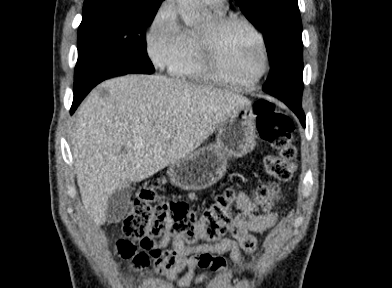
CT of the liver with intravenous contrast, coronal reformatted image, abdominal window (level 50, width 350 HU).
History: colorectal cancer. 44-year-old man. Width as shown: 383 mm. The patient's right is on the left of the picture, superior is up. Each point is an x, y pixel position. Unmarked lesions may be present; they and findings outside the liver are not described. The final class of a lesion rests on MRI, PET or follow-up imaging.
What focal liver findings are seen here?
Two focal liver lesions are marked on this plane.
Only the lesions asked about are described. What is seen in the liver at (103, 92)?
Hypoattenuating lesion in the liver, about 1.4 x 1.2 cm. It has about 45 HU lower attenuation than the background liver (50 versus 95 HU). It was classed as malignant.
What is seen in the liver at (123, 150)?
Rounded hypoattenuating focal lesion in the liver, about 1.1 x 1.0 cm. It measures about 45 HU relative to about 95 HU in the background liver. It proved to be malignant.